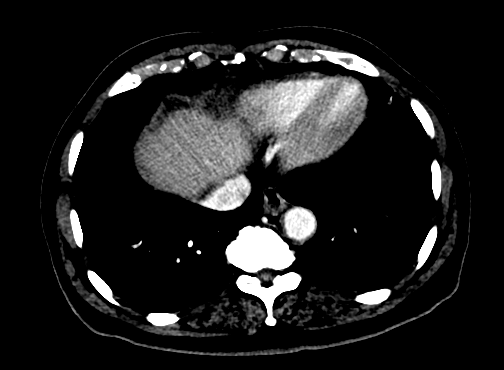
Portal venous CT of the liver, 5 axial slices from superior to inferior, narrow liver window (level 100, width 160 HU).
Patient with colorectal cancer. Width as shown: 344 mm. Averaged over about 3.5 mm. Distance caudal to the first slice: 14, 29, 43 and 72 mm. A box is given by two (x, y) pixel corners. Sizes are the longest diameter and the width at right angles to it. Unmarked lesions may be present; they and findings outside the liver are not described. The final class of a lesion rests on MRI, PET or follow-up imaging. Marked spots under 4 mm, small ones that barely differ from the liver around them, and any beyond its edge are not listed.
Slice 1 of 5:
No liver lesion was outlined on this slice. The liver measures about 105 HU.
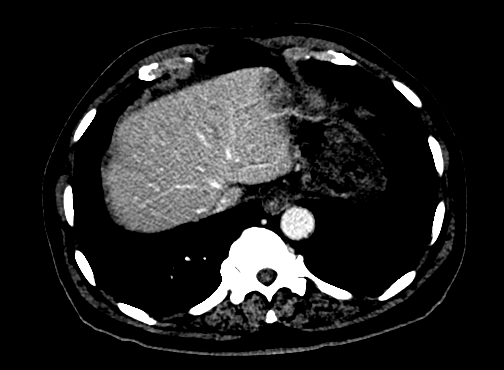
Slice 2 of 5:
No focal liver lesion is marked on this slice. Liver attenuation is about 110 HU.
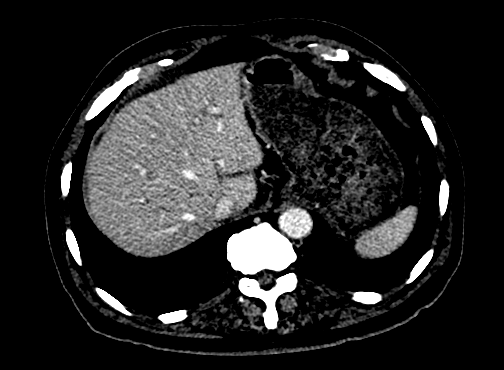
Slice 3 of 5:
No focal lesion was marked in the liver shown. Liver attenuation is about 105 HU.
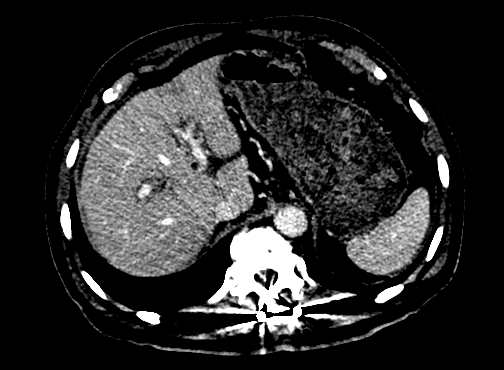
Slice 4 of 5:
No focal liver lesion is marked on this slice. The liver measures about 105 HU.
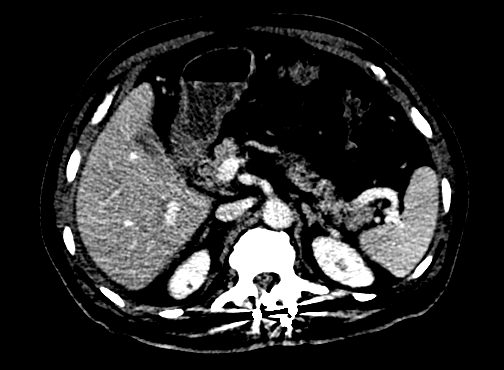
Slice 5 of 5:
No liver lesion is outlined on this slice. The liver measures about 105 HU.
Impression: No liver lesion was marked on any slice.